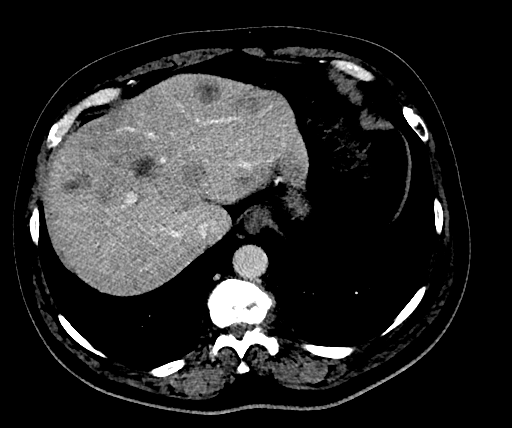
Portal venous CT of the liver, axial image through the mid liver, narrow liver window (level 70, width 150 HU).
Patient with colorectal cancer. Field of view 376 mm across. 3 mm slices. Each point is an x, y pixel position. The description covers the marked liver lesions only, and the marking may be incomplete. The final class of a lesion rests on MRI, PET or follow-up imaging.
- Findings: Four focal liver lesions are marked on this slice. (1) Hypoattenuating lesion, 20 by 16 mm, in the left lobe, at (209, 91). (2) 17 by 15 mm round mildly hypoattenuating lesion in the liver, at (196, 174). (3) 18 by 13 mm hypoattenuating focal lesion in the liver, at (147, 164). (4) Hypoattenuating lesion, 20 by 8 mm, in the right hepatic lobe, at (84, 179).
- Appearance: Lesion 1's attenuation is about 50 HU; the background liver is about 80 HU.
- Impression: Multiple liver lesions in both lobes, up to 20 mm here. All are hypoattenuating to the liver.
- Outcome: All of them were classed as malignant on MRI, PET or follow-up.